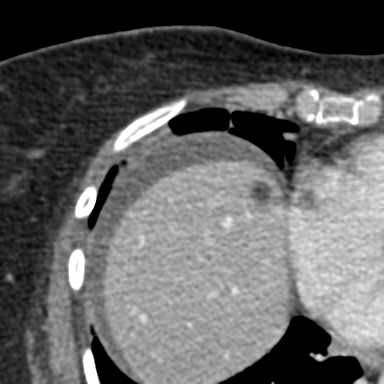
Liver CT, contrast-enhanced, magnified axial image, soft-tissue window, W 400 L 40.
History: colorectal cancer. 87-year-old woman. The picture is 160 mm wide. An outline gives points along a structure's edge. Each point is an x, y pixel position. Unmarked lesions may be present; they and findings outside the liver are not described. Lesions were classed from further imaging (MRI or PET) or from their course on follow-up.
Findings: An oval hypoattenuating lesion is seen in the liver; it measures about 14 x 11 mm on this slice. Its attenuation is about -5 HU; the background liver is about 100 HU. It is well defined. Its outline runs through 252,174 265,178 271,184 271,203 263,207 250,203 246,197 246,184.
IMPRESSION: Oval hypoattenuating lesion in the liver, 14 mm on this slice.
Final class: Benign.